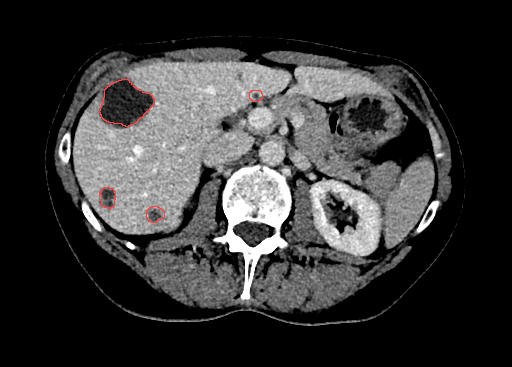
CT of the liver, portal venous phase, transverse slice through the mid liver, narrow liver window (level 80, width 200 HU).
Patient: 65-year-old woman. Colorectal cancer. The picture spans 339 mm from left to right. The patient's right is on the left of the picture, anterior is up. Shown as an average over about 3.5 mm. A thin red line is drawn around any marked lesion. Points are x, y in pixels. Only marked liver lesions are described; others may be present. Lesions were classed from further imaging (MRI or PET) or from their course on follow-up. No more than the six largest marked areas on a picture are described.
FINDINGS: Four focal liver lesions are marked on this slice. (1) 37 by 30 mm round markedly hypoattenuating lesion in the right lobe, at (123, 103). (2) 14 by 9 mm hypoattenuating lesion in the right liver lobe, posteriorly, about 30 HU, at (108, 195). (3) 8 by 6 mm hypoattenuating lesion in the right liver lobe, posteriorly, with the slice passing through its superior margin, at (153, 214). (4) 5 mm hypoattenuating lesion in the liver, at (255, 95). Lesion 4 is too small to characterize on this CT alone. Lesion 1 has about 100 HU lower attenuation than the background liver (10 versus 110 HU). It is well defined.
Conclusion: Multiple liver lesions, up to 37 mm here. All are hypoattenuating to the liver.
Final classification: All of them were benign.